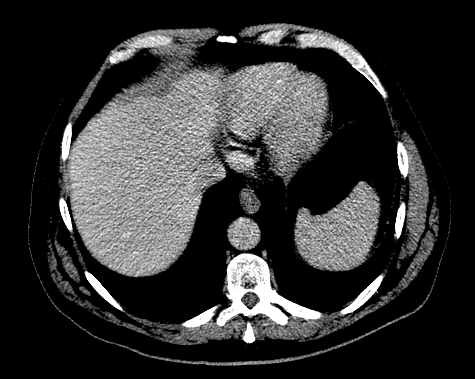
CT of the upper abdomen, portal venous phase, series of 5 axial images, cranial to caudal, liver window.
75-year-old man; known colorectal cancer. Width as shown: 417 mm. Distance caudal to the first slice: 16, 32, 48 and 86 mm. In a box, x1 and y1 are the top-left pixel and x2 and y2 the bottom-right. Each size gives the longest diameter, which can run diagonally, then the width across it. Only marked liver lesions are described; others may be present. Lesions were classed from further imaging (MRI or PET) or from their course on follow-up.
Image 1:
No focal lesion was marked in the liver shown.
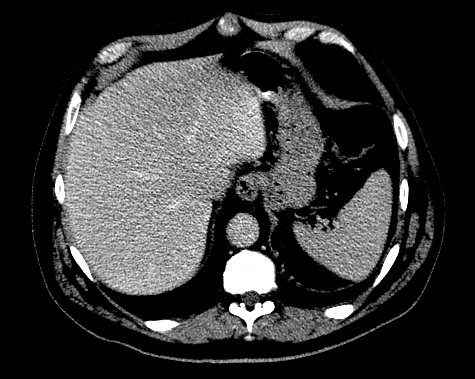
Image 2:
No liver lesion was outlined on this slice.
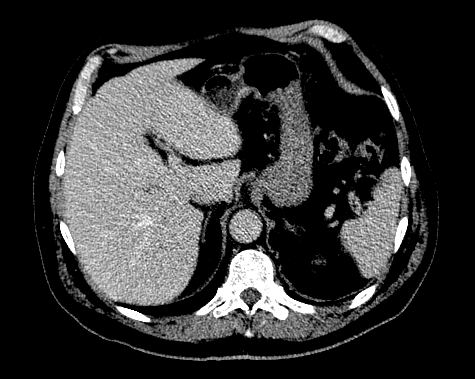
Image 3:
No liver lesion is outlined on this slice.
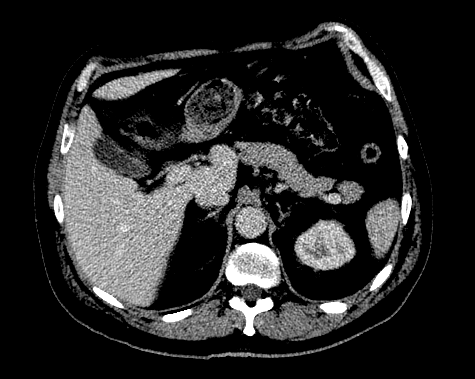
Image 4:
No liver lesion is outlined on this slice.
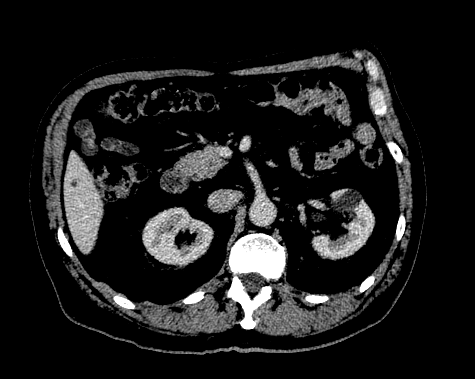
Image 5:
A hypoattenuating lesion is seen in the right liver lobe; it measures about 9 x 7 mm on this slice. It is too small to characterize. Position: x1=70 y1=178 x2=77 y2=187.
Summary: The scan shows one marked liver lesion in the right lobe.
Outcome: On further imaging or long-term follow-up, it proved benign.